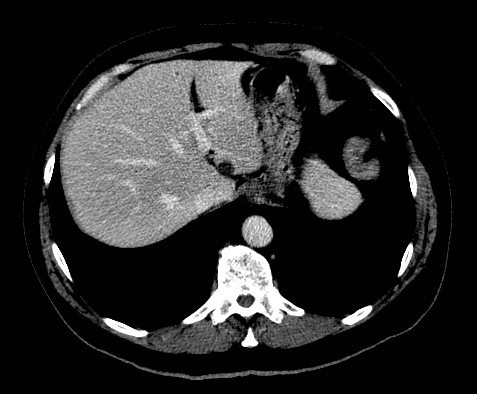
Portal venous CT of the liver, axial image, liver window.
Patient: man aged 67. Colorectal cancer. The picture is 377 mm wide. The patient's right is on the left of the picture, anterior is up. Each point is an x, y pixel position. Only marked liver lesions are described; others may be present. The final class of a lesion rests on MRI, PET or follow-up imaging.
FINDINGS: This slice shows two marked liver lesions. (1) Round markedly hypoattenuating focal lesion, 11 x 10 mm, in the left lobe, at (225, 168). (2) 5 mm hypoattenuating lesion in the left lobe, at (176, 73). Lesion 2 is too small to characterize. Lesion 1's attenuation is about 5 HU; the background liver is about 90 HU. It is well circumscribed.
IMPRESSION: Two liver lesions in the left lobe, the larger 11 mm on this slice.
Outcome: Both were classed as benign on MRI, PET or follow-up.